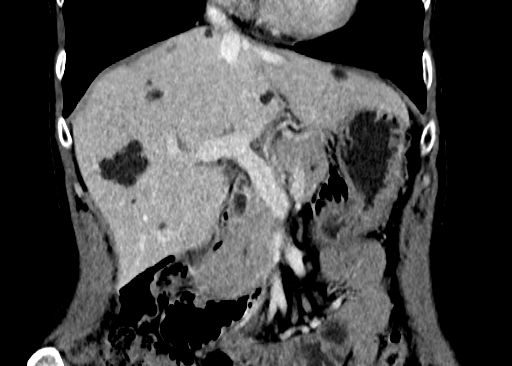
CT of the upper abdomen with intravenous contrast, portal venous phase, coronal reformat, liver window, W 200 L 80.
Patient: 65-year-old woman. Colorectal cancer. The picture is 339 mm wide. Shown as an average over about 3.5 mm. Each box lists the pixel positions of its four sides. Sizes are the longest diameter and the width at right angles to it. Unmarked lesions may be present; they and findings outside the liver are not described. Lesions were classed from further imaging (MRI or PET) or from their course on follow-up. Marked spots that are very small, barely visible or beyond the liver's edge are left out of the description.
- Findings: At least six marked liver lesions are seen on this plane. (1) 35 by 26 mm markedly hypoattenuating lesion in the right lobe, within left=103, top=140, right=147, bottom=186. (2) Ovoid markedly hypoattenuating focal lesion, 10 by 7 mm, about 10 HU, in the left liver lobe, subcapsular, with the plane passing through its anterior margin, within left=332, top=67, right=346, bottom=77. (3) 10 by 8 mm hypoattenuating focal lesion in the right liver lobe, with the plane passing through its posterior margin, within left=150, top=87, right=162, bottom=99. (4) Hypoattenuating lesion, 10 by 6 mm, in the liver, within left=261, top=91, right=271, bottom=102. (5) 8 by 6 mm hypoattenuating lesion in the liver, within left=157, top=221, right=167, bottom=229. (6) Hypoattenuating lesion, 6 mm, in the liver, near the hepatic dome, within left=203, top=29, right=211, bottom=37. Lesions 5 and 6 are under 1 cm, too small to characterize on CT.
- Appearance: Lesion 1 has about 100 HU lower attenuation than the background liver (10 versus 110 HU). It is well circumscribed.
- Impression: Multiple liver lesions in both lobes, up to 35 mm here. All are hypoattenuating to the liver.
- Outcome: All of them were classed as benign on MRI, PET or follow-up.